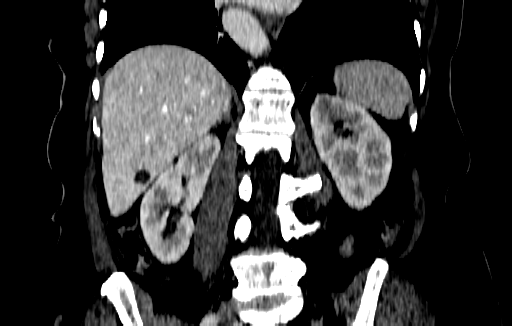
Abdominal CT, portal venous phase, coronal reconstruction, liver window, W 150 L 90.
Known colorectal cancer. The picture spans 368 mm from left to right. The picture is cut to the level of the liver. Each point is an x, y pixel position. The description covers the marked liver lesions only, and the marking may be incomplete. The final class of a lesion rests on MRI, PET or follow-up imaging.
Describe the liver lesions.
Ovoid hypoattenuating lesion in the right liver lobe, about 1.2 x 0.9 cm.
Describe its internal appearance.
Its attenuation is about 25 HU; the background liver is about 110 HU. It is well circumscribed.
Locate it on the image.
It lies at (142, 175).
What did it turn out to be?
It was classed as benign on MRI, PET or follow-up.